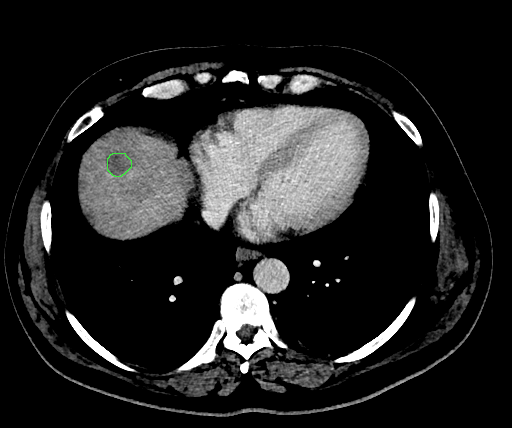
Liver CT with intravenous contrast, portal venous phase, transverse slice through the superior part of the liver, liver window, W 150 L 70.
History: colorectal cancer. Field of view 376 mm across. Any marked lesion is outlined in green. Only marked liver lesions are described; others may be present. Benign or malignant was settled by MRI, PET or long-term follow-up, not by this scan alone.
{"findings": "This slice shows a rounded mildly hypoattenuating focal lesion of about 17 x 16 mm in the right hepatic lobe.", "appearance": "It measures about 50 HU relative to about 70 HU in the background liver.", "impression": "Rounded mildly hypoattenuating focal lesion of 17 mm in the right hepatic lobe.", "outcome": "It proved malignant."}